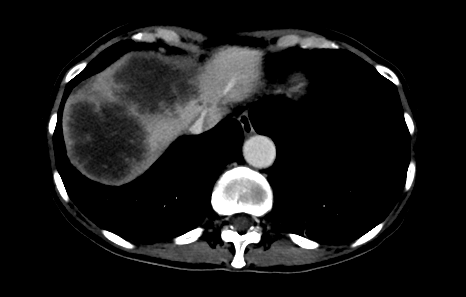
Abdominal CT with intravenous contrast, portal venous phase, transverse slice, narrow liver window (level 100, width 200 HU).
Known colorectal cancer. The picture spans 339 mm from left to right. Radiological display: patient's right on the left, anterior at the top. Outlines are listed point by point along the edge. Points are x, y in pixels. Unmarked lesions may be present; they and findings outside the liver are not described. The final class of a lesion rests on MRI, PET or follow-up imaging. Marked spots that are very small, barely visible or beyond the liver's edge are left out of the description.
- Findings: There is a heterogeneous lesion mainly in the right lobe, extending to the liver capsule, measuring about 118 x 66 mm.
- Appearance: It measures mostly 20 to 50 HU, relative to about 95 HU in the adjacent liver.
- Position: 159,51 196,55 202,67 199,101 180,108 177,118 141,114 134,105 126,105 146,131 142,158 136,159 119,181 91,175 71,155 72,106 120,104 114,94 118,88 116,70 134,53.
- Impression: Heterogeneous lesion mainly in the right lobe, up to 118 mm here.
- Outcome: Malignant lesion.